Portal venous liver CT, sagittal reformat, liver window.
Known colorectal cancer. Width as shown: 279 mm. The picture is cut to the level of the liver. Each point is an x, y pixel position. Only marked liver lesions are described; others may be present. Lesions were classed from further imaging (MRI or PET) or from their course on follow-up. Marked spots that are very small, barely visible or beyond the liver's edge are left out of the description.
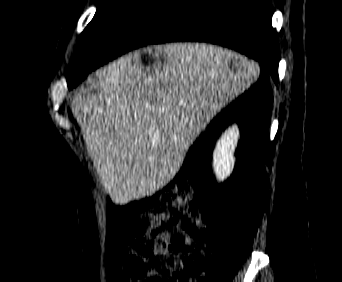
At least two marked liver lesions are seen on this plane. (1) 2.9 x 1.9 cm heterogeneous lesion in the right hepatic lobe, at (151, 59). (2) Hypoattenuating focal lesion, 1.6 x 1.3 cm, in the right lobe, with the plane passing through its right margin, at (94, 89). Most of lesion 1 measures between 35 and 80 HU, relative to about 105 HU in the background liver. On further imaging or long-term follow-up, both proved benign.